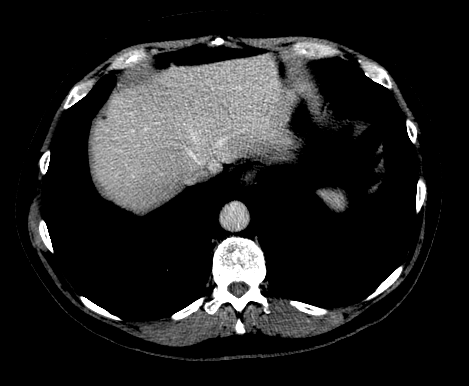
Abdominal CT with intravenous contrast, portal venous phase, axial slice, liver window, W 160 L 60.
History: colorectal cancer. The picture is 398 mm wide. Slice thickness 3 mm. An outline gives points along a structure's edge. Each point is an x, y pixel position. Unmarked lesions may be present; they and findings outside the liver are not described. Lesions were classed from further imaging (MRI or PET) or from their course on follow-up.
FINDINGS: Hypoattenuating lesion in the right hepatic lobe, about 4 mm. It is too small to characterize. Outline: (102, 115) (105, 115) (106, 117) (103, 119) (101, 117).
Conclusion: Hypoattenuating lesion of 4 mm in the right hepatic lobe.
Outcome: MRI, PET or follow-up imaging showed it to be benign.